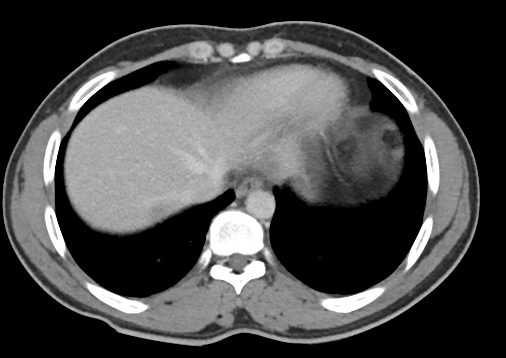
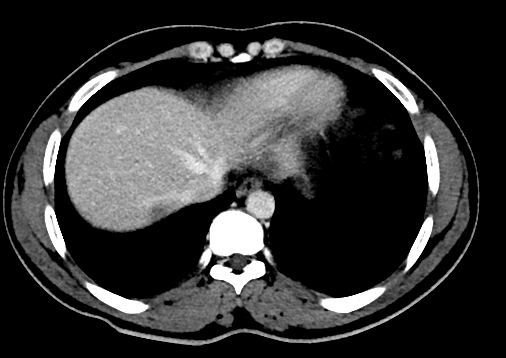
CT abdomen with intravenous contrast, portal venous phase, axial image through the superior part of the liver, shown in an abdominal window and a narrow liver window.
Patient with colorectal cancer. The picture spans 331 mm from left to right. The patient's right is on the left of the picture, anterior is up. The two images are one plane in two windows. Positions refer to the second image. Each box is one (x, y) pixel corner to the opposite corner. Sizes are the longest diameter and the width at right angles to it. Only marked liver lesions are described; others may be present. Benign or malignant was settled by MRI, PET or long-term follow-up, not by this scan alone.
Description: Two marked liver lesions are seen on this slice. (1) 14 by 9 mm hypoattenuating focal lesion in the liver, within (262, 152) to (279, 168). (2) 9 by 7 mm hypoattenuating lesion in the right lobe, subcapsular, with the slice passing through its superior margin, within (152, 206) to (165, 216). Lesion 1 has about 30 HU lower attenuation than the adjacent liver (55 versus 85 HU).
Summary: Two liver lesions, the larger 14 mm on this slice.
Outcome: Both were classed as benign on MRI, PET or follow-up.